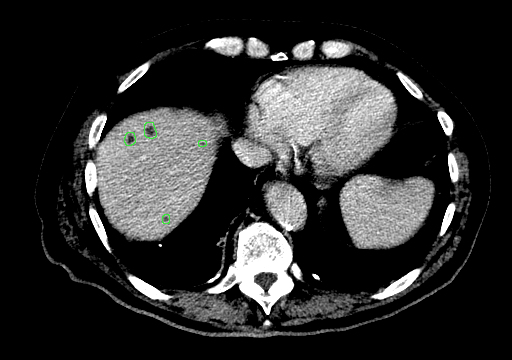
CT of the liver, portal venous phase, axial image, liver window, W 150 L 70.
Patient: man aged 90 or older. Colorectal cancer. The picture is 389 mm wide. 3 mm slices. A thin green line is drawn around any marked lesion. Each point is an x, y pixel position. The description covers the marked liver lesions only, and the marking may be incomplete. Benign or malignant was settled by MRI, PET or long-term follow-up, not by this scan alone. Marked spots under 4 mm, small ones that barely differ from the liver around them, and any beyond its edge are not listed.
{"findings": "This slice shows at least three marked liver lesions. (1) 1.0 x 0.6 cm oval hypoattenuating focal lesion in the right lobe, near the hepatic dome, at (149, 129). (2) Hypoattenuating lesion, 0.8 x 0.6 cm, in the right hepatic lobe, near the hepatic dome, at (130, 139). (3) 0.4 cm hypoattenuating lesion in the right hepatic lobe, near the dome, posteriorly, at (166, 218). Lesions 2 and 3 are too small to characterize.", "appearance": "Lesion 1 measures about 35 HU relative to about 90 HU in the background liver. It is well defined.", "impression": "Multiple liver lesions in the right lobe, up to 1.0 cm here. All are hypoattenuating to the liver.", "outcome": "All of them were classed as benign on MRI, PET or follow-up."}